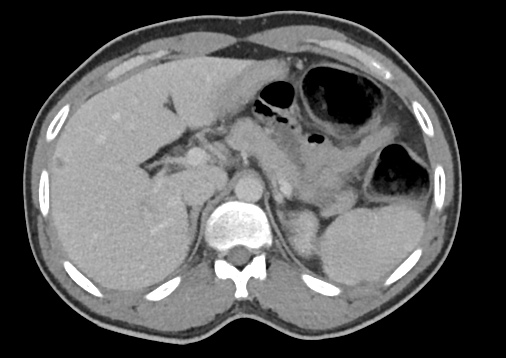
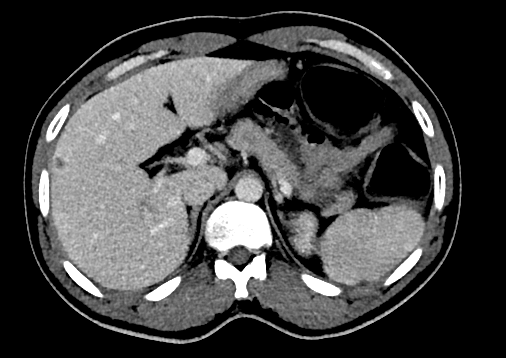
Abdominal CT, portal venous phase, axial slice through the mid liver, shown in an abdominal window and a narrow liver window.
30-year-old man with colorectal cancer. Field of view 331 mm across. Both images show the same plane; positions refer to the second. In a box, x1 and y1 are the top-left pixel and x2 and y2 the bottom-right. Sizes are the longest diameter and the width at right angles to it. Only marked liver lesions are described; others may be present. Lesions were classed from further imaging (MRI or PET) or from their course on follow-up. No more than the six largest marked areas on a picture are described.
Findings: Two marked liver lesions are seen on this slice. (1) Hypoattenuating lesion, 7 x 5 mm, in the right liver lobe, within x1=56 y1=158 x2=63 y2=168. (2) 8 x 4 mm hypoattenuating lesion in the right lobe, with the slice passing through its inferior margin, within x1=141 y1=201 x2=150 y2=209. Lesion 1 is too small to characterize.
Summary: Two liver lesions in the right lobe, the larger 8 mm on this slice.
Outcome: Both were classed as benign on MRI, PET or follow-up.